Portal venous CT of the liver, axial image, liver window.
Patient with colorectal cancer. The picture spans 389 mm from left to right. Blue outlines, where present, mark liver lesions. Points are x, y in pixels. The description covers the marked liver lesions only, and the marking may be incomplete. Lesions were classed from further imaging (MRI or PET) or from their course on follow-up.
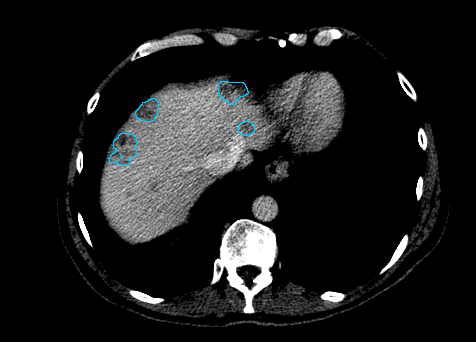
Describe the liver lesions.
Four marked liver lesions are seen on this slice. (1) 2.9 x 2.1 cm heterogeneous lesion in the right hepatic lobe, at (125, 144). (2) 2.4 x 1.7 cm heterogeneous lesion in the left hepatic lobe, subcapsular, mostly 50 to 95 HU, at (231, 92). (3) 2.0 x 1.5 cm ovoid heterogeneous lesion in the liver, subcapsular, mostly 65 to 85 HU, at (148, 111). (4) 1.2 x 1.0 cm rounded hypoattenuating focal lesion in the left lobe, about 80 HU, at (246, 128).
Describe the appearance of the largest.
Lesion 1's attenuation varies from about 50 to 95 HU, relative to about 105 HU in the background liver.
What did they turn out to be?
MRI, PET or follow-up imaging showed all of them to be benign.